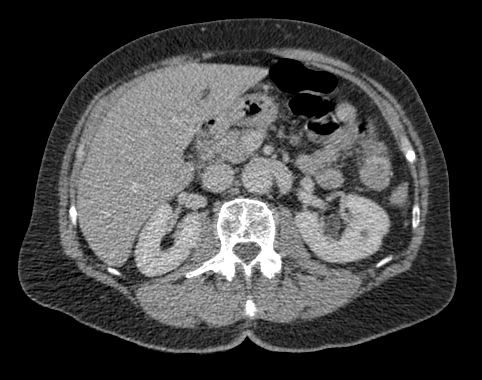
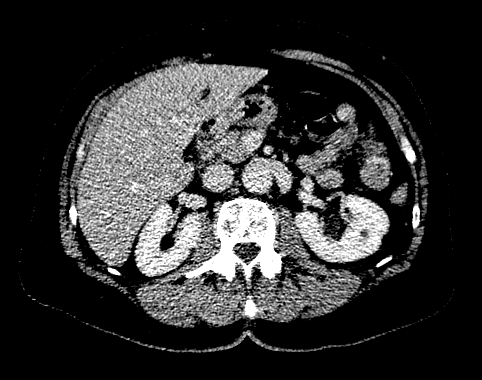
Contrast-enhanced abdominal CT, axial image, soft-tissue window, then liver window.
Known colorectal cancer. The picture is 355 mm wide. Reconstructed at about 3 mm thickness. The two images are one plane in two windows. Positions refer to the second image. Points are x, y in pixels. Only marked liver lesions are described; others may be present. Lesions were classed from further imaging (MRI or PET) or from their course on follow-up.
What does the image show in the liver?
No focal lesion was marked in the liver shown.